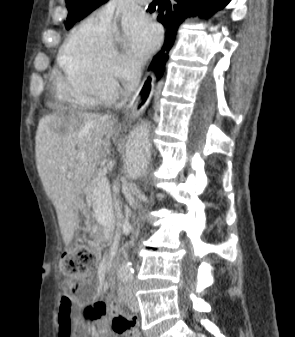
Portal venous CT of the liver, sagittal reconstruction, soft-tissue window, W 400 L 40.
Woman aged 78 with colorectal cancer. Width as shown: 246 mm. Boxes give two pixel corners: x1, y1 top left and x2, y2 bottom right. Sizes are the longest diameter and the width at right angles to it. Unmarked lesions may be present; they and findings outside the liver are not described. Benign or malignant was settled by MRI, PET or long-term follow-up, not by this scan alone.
Liver: There is an ovoid hypoattenuating mass lesion in the left liver lobe, measuring about 31 by 23 mm. It has about 35 HU lower attenuation than the background liver (75 versus 110 HU). Location on the image: x1=48 y1=109 x2=82 y2=133.
IMPRESSION: Ovoid hypoattenuating mass lesion in the left liver lobe, 31 mm on this plane.
Outcome: On further imaging or long-term follow-up, it proved malignant.